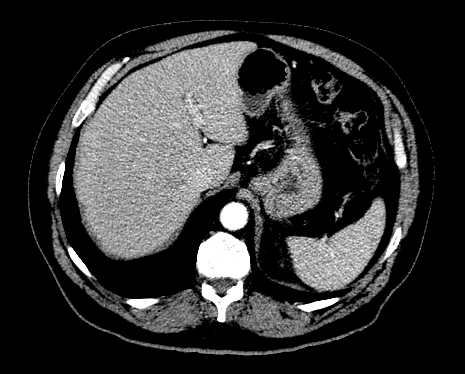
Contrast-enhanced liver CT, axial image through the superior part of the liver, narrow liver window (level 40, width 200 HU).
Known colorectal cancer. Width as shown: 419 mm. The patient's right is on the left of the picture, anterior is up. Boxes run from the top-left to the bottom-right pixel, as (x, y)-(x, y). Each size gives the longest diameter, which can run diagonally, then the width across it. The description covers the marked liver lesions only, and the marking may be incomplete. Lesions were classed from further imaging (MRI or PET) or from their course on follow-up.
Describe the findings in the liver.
No liver lesion is outlined on this slice. Liver attenuation is about 65 HU.